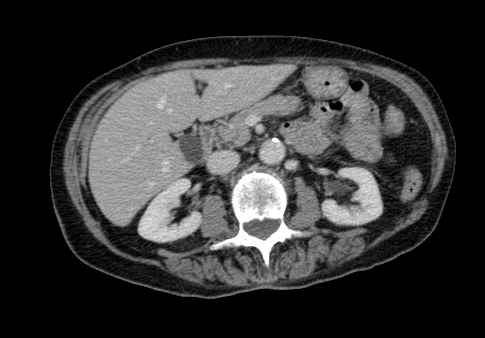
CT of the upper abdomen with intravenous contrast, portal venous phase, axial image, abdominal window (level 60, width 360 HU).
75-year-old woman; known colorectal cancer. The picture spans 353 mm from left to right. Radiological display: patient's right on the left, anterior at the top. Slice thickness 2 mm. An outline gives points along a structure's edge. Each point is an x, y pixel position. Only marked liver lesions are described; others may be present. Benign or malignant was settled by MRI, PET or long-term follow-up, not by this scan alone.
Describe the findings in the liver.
There is an ovoid markedly hypoattenuating focal lesion in the liver, measuring about 21 by 16 mm.
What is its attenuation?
Its attenuation is about 5 HU; the adjacent liver is about 95 HU.
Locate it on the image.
Outline: (187, 135) (194, 136) (201, 142) (201, 156) (191, 162) (185, 162) (183, 151) (181, 148) (180, 140) (182, 137).
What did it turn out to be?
It proved benign.